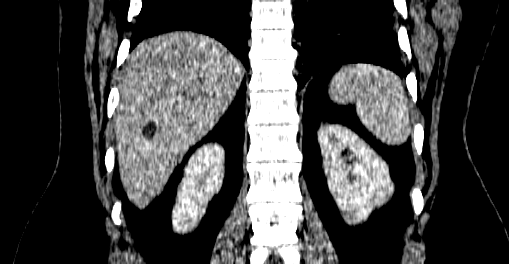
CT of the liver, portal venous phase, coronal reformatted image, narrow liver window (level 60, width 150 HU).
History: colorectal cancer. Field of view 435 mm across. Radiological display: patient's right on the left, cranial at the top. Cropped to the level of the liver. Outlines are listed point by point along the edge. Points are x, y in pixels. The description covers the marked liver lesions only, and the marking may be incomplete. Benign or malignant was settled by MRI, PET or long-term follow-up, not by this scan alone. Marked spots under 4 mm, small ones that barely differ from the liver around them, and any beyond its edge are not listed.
{"findings": "There is a rounded markedly hypoattenuating lesion in the right liver lobe, measuring about 15 by 13 mm.", "appearance": "It measures about 5 HU relative to about 75 HU in the background liver. It is well defined.", "position": "Its edge follows 147,122 155,122 154,124 156,127 155,128 156,131 153,137 142,135 142,126 144,126.", "impression": "Rounded markedly hypoattenuating lesion of 15 mm in the right liver lobe.", "outcome": "It proved benign."}